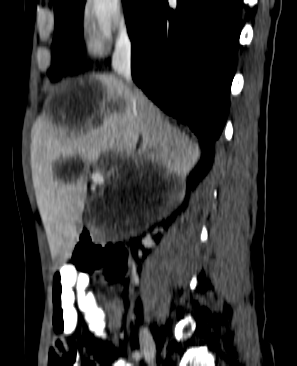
Abdominal CT with intravenous contrast, portal venous phase, sagittal reformat, narrow liver window (level 100, width 200 HU).
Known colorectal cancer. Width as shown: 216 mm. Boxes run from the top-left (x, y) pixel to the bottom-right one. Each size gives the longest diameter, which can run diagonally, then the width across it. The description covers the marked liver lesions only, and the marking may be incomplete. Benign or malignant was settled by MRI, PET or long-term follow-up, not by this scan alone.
Description: This plane shows two marked areas that are joined on neighboring planes. (1) Heterogeneous mass lesion, 96 x 69 mm, in the liver, within (52, 149) to (179, 241). (2) 62 x 45 mm heterogeneous lesion in the liver, extending to the liver capsule, mostly 30 to 65 HU, within (43, 72) to (127, 134). Part 1's attenuation varies from about 20 to 55 HU, relative to about 105 HU in the background liver. Its attenuation is lowest at the center.
Final class: Malignant.